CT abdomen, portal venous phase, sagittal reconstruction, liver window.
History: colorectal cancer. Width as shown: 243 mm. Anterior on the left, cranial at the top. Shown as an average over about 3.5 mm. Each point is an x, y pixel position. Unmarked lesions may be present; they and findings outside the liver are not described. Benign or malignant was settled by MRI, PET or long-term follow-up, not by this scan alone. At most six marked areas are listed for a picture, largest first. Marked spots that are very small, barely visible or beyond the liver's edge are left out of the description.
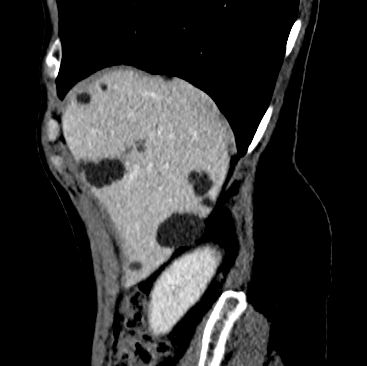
This plane shows at least nine marked areas in the liver. Areas 2 and 6 are parts of one outlined lesion. (1) 3.4 x 2.6 cm markedly hypoattenuating focal lesion in the right liver lobe, in its inferior part, subcapsular, at (178, 229). (2) 2.9 x 2.0 cm markedly hypoattenuating focal lesion in the right lobe, at (109, 169). (3) 2.8 x 1.5 cm hypoattenuating lesion in the right lobe, posteriorly, at (201, 180). (4) 1.0 x 0.8 cm hypoattenuating lesion in the right lobe, anteriorly, at (84, 97). (5) Hypoattenuating lesion, 0.8 cm, in the right liver lobe, inferiorly, at (135, 265). (6) 0.9 x 0.6 cm hypoattenuating lesion in the right lobe, at (140, 143). Area 1's attenuation is about 10 HU; the background liver is about 110 HU. It is well defined. All of them were classed as benign.